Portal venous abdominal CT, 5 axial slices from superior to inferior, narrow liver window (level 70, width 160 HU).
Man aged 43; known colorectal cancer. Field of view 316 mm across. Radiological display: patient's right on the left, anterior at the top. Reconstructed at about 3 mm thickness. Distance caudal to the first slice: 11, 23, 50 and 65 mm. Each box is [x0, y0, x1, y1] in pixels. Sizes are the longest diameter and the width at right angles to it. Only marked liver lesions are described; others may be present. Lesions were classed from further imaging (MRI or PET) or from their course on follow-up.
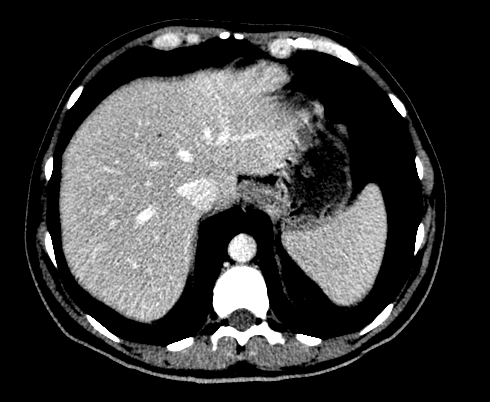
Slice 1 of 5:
There is a hypoattenuating lesion in the liver, measuring about 0.4 cm. It is too small to characterize. Its bounding box is [157, 132, 161, 137].
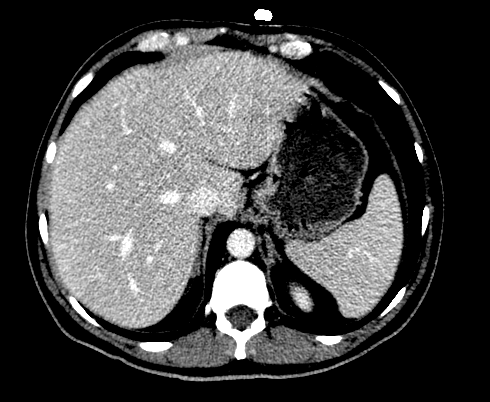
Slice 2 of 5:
No focal liver lesion is marked on this slice. Liver attenuation is about 100 HU.
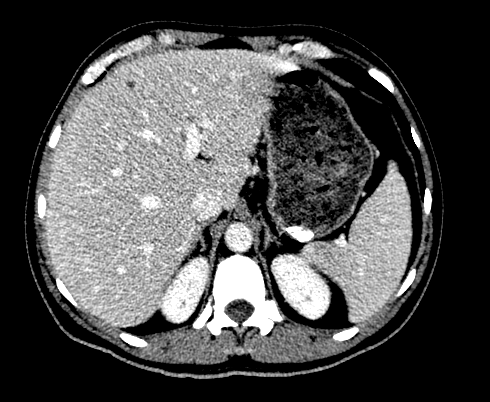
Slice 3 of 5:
There is a hypoattenuating lesion in the liver, measuring about 0.6 cm. It is too small to characterize. It lies within [126, 79, 134, 88].
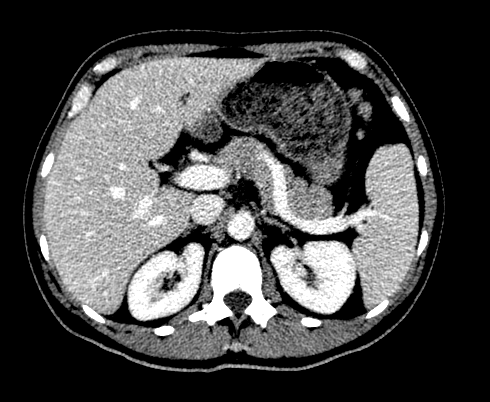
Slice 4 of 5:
No liver lesion was outlined on this slice. The liver measures about 100 HU.
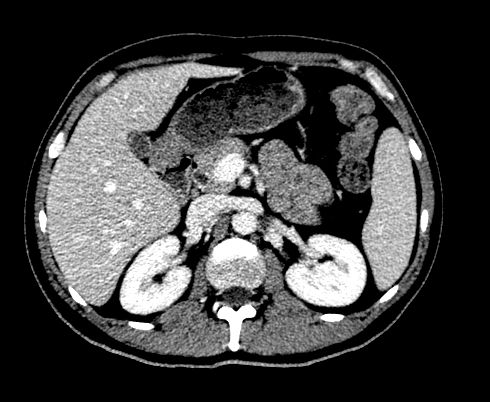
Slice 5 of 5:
No liver lesion was outlined on this slice. Liver attenuation is about 105 HU.
Impression: The scan shows two marked liver lesions.
Outcome: Both were classed as benign on MRI, PET or follow-up.